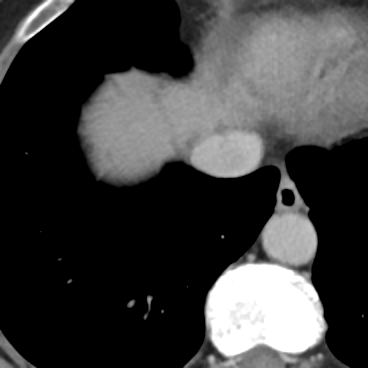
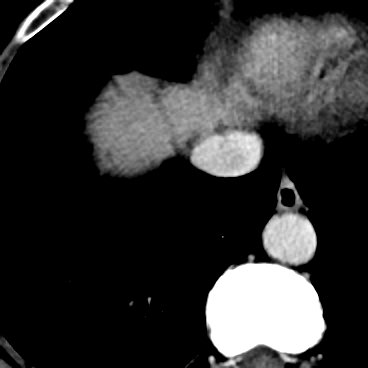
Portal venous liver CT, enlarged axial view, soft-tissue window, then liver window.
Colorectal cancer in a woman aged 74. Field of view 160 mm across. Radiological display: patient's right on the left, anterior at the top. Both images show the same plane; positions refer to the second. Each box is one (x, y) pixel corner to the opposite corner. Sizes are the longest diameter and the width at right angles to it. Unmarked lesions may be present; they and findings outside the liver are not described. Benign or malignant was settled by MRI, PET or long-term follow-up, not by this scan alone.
- Findings: This slice shows a hypoattenuating focal lesion of about 5 by 3 mm in the right liver lobe.
- Appearance: It is under 1 cm, too small to characterize on CT.
- Position: It lies within (106, 150) to (111, 159).
- Impression: Hypoattenuating focal lesion in the right liver lobe, 5 mm on this slice.
- Outcome: It was classed as benign on MRI, PET or follow-up.